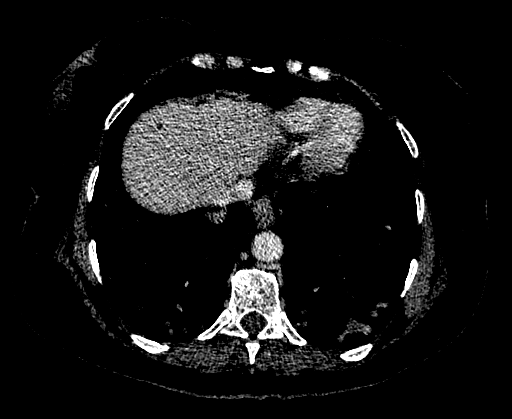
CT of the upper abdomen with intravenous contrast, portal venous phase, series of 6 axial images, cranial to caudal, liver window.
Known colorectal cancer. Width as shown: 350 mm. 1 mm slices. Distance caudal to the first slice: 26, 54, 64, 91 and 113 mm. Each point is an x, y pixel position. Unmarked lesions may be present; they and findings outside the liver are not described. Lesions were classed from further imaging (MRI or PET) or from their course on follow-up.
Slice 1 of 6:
There is a hypoattenuating lesion in the liver, near the hepatic dome, measuring about 0.7 x 0.4 cm. It is under 1 cm, too small to characterize on CT. Location on the image: (159, 126).
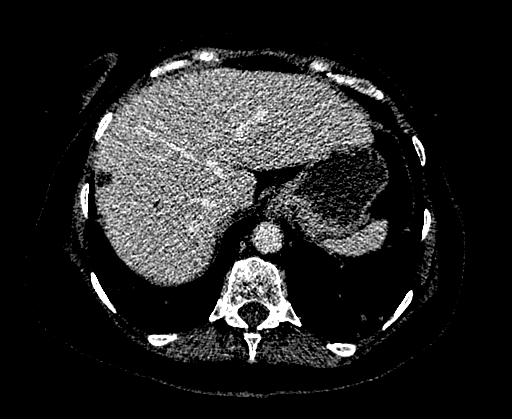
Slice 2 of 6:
Two focal liver lesions are marked on this slice. (1) 1.2 x 1.1 cm round markedly hypoattenuating lesion in the right lobe, subcapsular, at (104, 178). (2) 0.6 x 0.4 cm hypoattenuating focal lesion in the right lobe, at (155, 204). Lesion 2 is too small to characterize on this CT alone. Lesion 1 has about 80 HU lower attenuation than the background liver (20 versus 100 HU). Its margin is well defined.
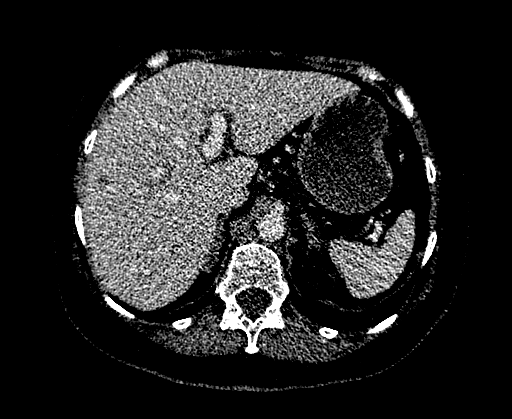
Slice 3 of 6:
A hypoattenuating focal lesion is seen in the right hepatic lobe; it measures about 0.8 cm on this slice. It is too small to characterize. Position: (102, 179).
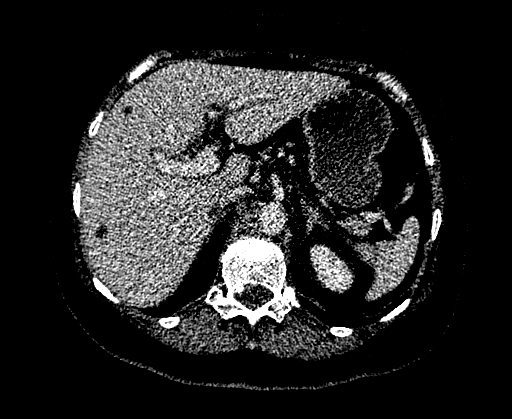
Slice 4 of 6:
Two focal liver lesions are marked on this slice. (1) Hypoattenuating lesion, 1.1 x 1.0 cm, in the right lobe, at (101, 231). (2) 0.9 cm hypoattenuating lesion in the right hepatic lobe, anteriorly, at (127, 110). Lesion 2 is too small to characterize. Lesion 1 measures about 15 HU relative to about 95 HU in the background liver. It is well circumscribed.
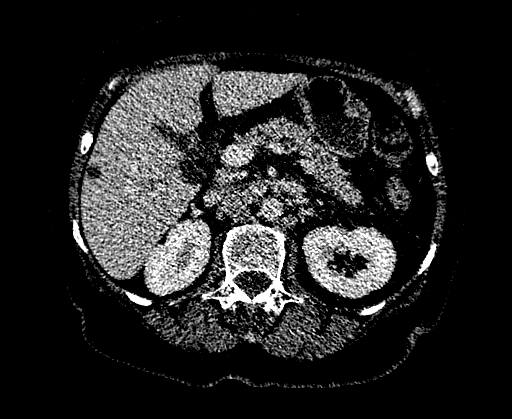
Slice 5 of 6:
Two focal liver lesions are marked on this slice. (1) 1.6 x 1.3 cm markedly hypoattenuating lesion in the liver, subcapsular, at (191, 174). (2) 1.0 x 0.9 cm round markedly hypoattenuating focal lesion in the right hepatic lobe, in its inferior part, at (93, 171). Lesion 1's attenuation is about 10 HU; the background liver is about 90 HU.
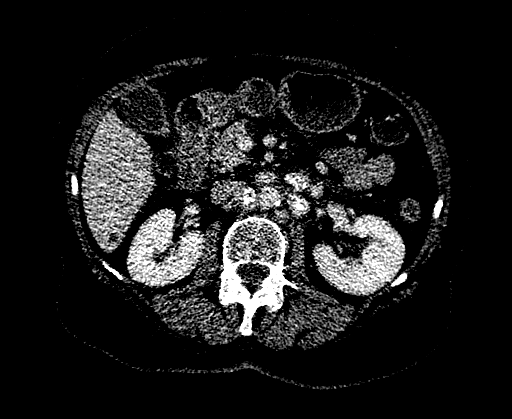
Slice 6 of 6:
Hypoattenuating lesion in the right lobe, inferiorly, posteriorly, about 0.8 cm. It is too small to characterize. Position: (113, 237).
Conclusion: Disseminated liver lesions, more than 15. Across all its slices, the largest by volume extends 1.8 cm transverse, 1.6 cm anteroposterior and 1.6 cm craniocaudal, with a volume of about 1.8 mL.
Outcome: All of them were classed as benign on MRI, PET or follow-up.